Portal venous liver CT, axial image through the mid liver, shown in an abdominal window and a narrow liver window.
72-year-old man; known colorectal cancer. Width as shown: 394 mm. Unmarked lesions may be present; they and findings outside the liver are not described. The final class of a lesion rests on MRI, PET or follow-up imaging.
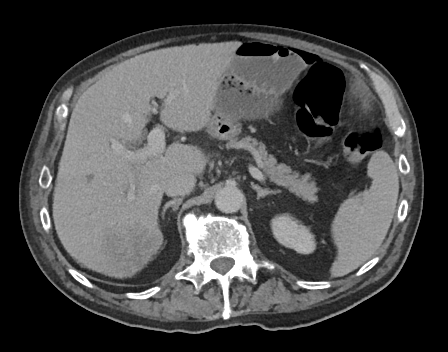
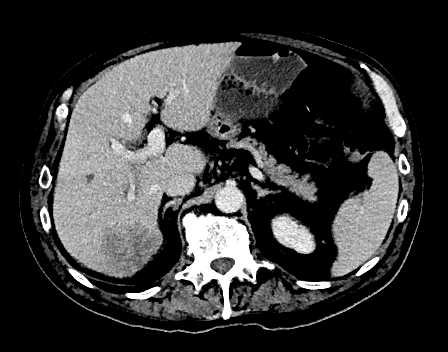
Findings: This slice shows a hypoattenuating lesion of about 5.2 x 4.2 cm in the right liver lobe, posteriorly. This slice passes through the inferior margin of the lesion. It has about 20 HU lower attenuation than the background liver (50 versus 70 HU).
Summary: Hypoattenuating lesion of 5.2 cm in the right liver lobe.
Outcome: It was classed as malignant on MRI, PET or follow-up.